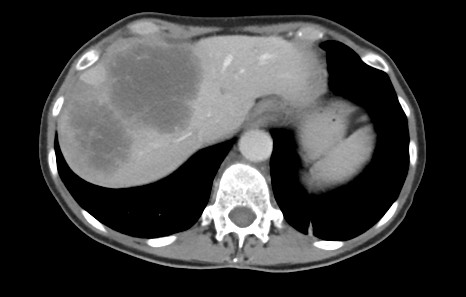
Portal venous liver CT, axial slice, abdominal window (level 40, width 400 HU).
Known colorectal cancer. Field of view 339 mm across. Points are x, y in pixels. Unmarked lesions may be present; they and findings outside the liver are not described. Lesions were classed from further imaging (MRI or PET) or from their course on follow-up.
One marked liver lesion is cut in two separate parts on this slice. (1) 7.3 x 7.2 cm round heterogeneous lesion in the liver, at (157, 85). (2) 5.2 x 4.0 cm hypoattenuating mass lesion in the right hepatic lobe, about 35 HU, at (102, 136). Part 1 measures mostly 20 to 45 HU, relative to about 100 HU in the background liver. The lesion was classed as malignant on MRI, PET or follow-up.